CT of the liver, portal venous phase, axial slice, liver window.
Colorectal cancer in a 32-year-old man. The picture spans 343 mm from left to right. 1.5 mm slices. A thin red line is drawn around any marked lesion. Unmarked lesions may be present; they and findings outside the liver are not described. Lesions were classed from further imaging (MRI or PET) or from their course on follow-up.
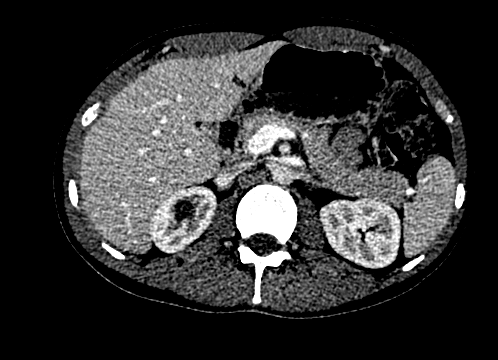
Findings: No liver lesion is outlined on this slice.